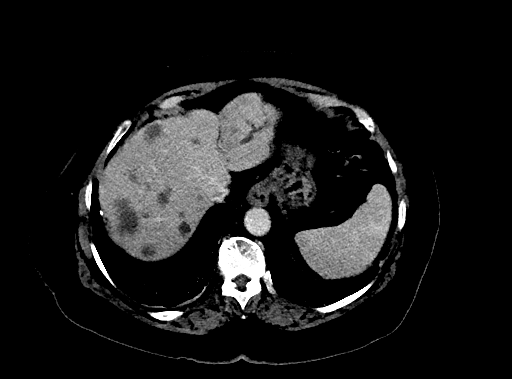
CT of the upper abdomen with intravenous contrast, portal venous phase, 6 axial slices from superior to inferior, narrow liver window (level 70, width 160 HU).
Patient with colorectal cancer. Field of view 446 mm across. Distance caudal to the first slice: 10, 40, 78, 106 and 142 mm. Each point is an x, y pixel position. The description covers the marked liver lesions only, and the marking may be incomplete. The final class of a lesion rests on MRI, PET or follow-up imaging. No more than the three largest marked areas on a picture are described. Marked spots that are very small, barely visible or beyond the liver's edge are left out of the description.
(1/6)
At least seven marked liver lesions are seen on this slice. (1) 3.3 x 2.3 cm ovoid hypoattenuating mass lesion in the right lobe, at (128, 219). (2) Round hypoattenuating lesion, 1.4 x 1.2 cm, in the right hepatic lobe, at (147, 251). (3) 1.7 x 1.0 cm hypoattenuating lesion in the right hepatic lobe, at (163, 199). Lesion 1 measures about 30 HU relative to about 75 HU in the background liver. All of them were classed as malignant.
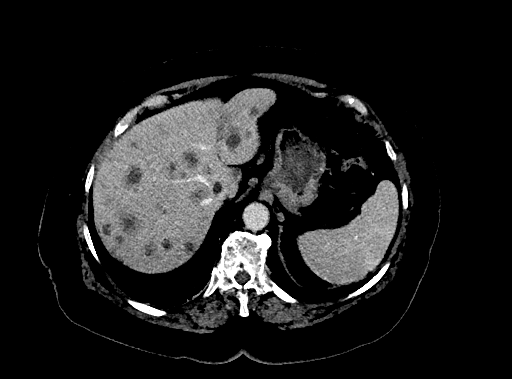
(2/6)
Numerous liver lesions are marked on this slice. (1) Heterogeneous lesion, 2.8 x 1.7 cm, in the left liver lobe, at (231, 138). (2) 1.5 x 1.3 cm round hypoattenuating lesion in the right liver lobe, with the slice passing through its inferior margin, at (129, 223). (3) 1.6 x 1.2 cm hypoattenuating focal lesion in the right liver lobe, at (134, 177). Most of lesion 1 measures between 30 and 65 HU, relative to about 80 HU in the background liver. Those listed proved to be malignant.
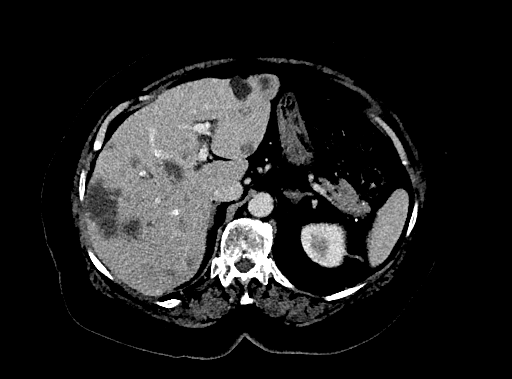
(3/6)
This slice shows at least seven marked areas in the liver. Some of them join outside this slice. (1) 6.3 x 3.8 cm irregular hypoattenuating lesion in the right lobe, at (102, 204). (2) Markedly hypoattenuating lesion, 2.2 x 1.7 cm, in the left lobe, subcapsular, at (241, 88). (3) Hypoattenuating lesion, 2.2 x 1.4 cm, in the liver, at (172, 170). Area 1's attenuation is about 35 HU; the background liver is about 80 HU. Malignant: area 1. Benign: areas 2 and 3.
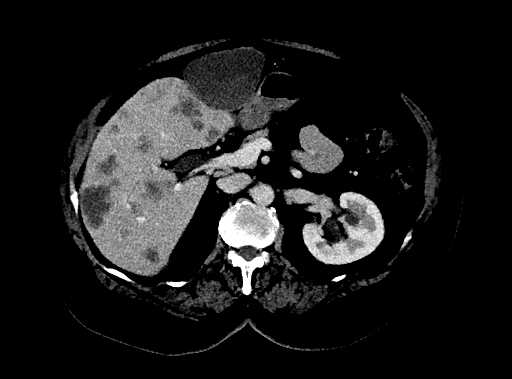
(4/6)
At least nine marked areas are seen in the liver on this slice. Areas 1 and 3 are parts of one outlined lesion. (1) 7.1 x 5.4 cm ovoid markedly hypoattenuating lesion mainly in the left lobe, extending to the liver capsule, at (227, 79). (2) 6.7 x 2.9 cm lobulated or irregular heterogeneous mass lesion in the right lobe, mostly 25 to 50 HU, at (96, 200). (3) 2.5 x 1.8 cm ovoid hypoattenuating focal lesion in the liver, at (186, 108). Area 1 has about 65 HU lower attenuation than the background liver (15 versus 80 HU). All of them proved malignant.
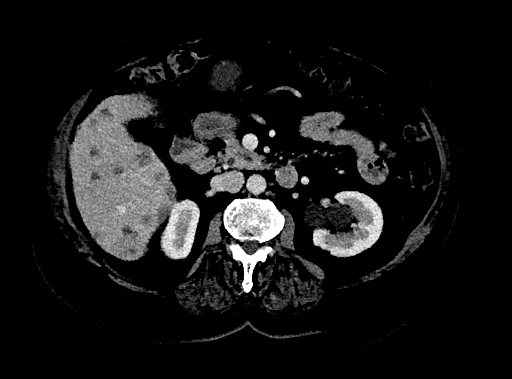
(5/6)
At least ten marked liver lesions are seen on this slice. (1) Hypoattenuating lesion, 1.3 x 1.2 cm, in the right liver lobe, at (144, 158). (2) 1.4 x 0.8 cm oval hypoattenuating lesion in the right lobe, with the slice passing through its superior margin, at (126, 231). (3) 0.9 cm hypoattenuating focal lesion in the right hepatic lobe, at (146, 219). Lesion 3 is too small to characterize on this CT alone. Lesion 1's attenuation is about 50 HU; the background liver is about 80 HU. All of them proved to be malignant.
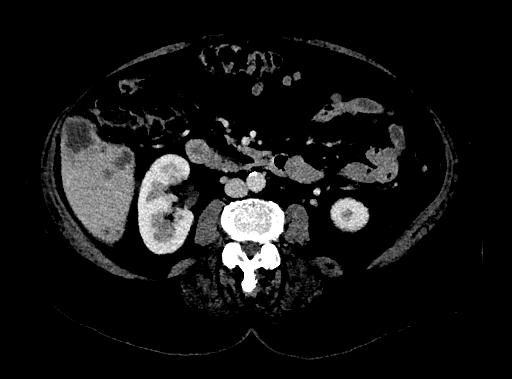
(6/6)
At least three marked liver lesions are seen on this slice. (1) Hypoattenuating mass lesion, 3.4 x 2.7 cm, in the right liver lobe, at (78, 139). (2) 2.9 x 1.4 cm hypoattenuating focal lesion in the right liver lobe, at (121, 162). (3) Hypoattenuating focal lesion, 0.8 x 0.6 cm, in the right liver lobe, at (106, 232). Lesion 3 is too small to characterize. Lesion 1 measures about 25 HU relative to about 70 HU in the background liver. All of them proved to be malignant.
IMPRESSION: More than 15 liver lesions are marked in the scan in both lobes. Over all slices, the largest is 8.4 x 6.6 x 5.6 cm in extent (transverse x anteroposterior x craniocaudal), about 110 mL.
Outcome: Both malignant and benign lesions are among them.